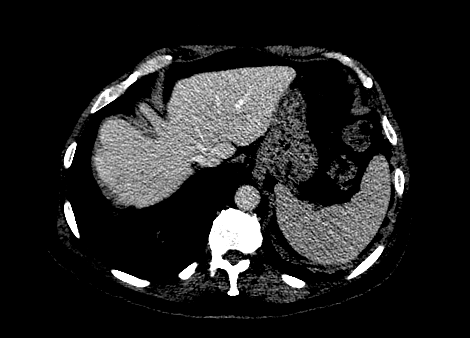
CT of the liver with intravenous contrast, portal venous phase, 5 axial slices from superior to inferior, liver window.
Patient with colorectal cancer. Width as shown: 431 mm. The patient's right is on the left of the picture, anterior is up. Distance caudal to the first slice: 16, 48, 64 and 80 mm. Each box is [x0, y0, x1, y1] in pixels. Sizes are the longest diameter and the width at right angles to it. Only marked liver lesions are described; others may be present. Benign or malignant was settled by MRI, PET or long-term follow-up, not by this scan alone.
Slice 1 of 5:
No focal liver lesion is marked on this slice. The liver measures about 95 HU.
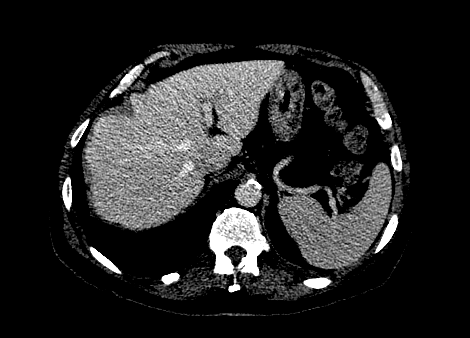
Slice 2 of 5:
No focal lesion was marked in the liver shown. The liver measures about 90 HU.
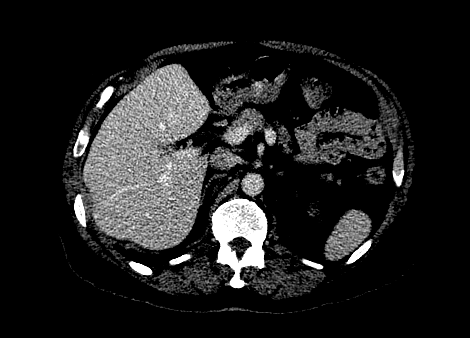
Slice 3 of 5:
No liver lesion is outlined on this slice. The liver measures about 95 HU.
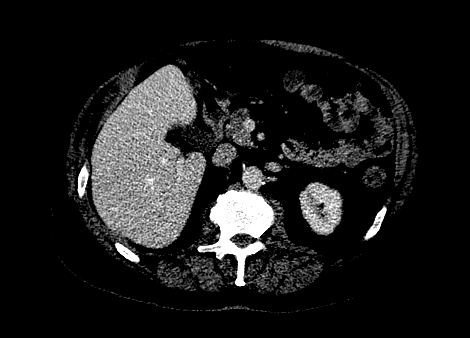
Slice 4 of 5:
No focal liver lesion is marked on this slice. The liver measures about 95 HU.
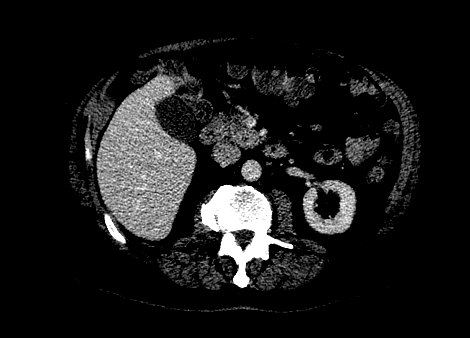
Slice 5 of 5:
No focal liver lesion is marked on this slice. The liver measures about 95 HU.
Conclusion: No liver lesion was marked on any slice.